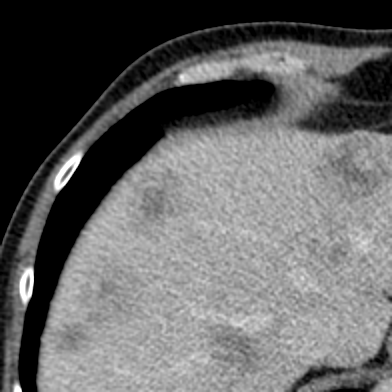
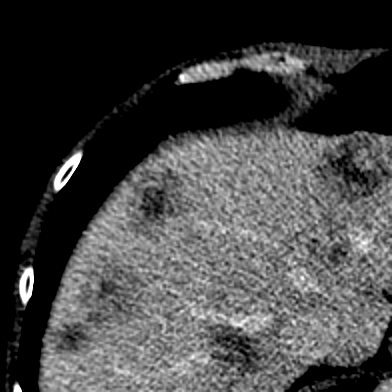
Portal venous liver CT, enlarged axial view, soft-tissue window, then liver window.
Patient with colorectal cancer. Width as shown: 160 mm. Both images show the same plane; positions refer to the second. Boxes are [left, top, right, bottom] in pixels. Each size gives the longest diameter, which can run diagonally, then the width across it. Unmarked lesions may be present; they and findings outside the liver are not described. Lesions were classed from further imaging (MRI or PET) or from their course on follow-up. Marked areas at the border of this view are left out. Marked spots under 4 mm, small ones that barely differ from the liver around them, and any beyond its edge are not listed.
Description: At least six marked areas are seen in the liver on this slice. Areas 4 and 6 join outside this slice. (1) Heterogeneous lesion, 28 x 24 mm, in the liver, within [124, 168, 177, 235]. (2) 26 x 19 mm ovoid hypoattenuating focal lesion in the liver, about 60 HU, within [208, 326, 263, 377]. (3) Hypoattenuating lesion, 25 x 18 mm, about 80 HU, in the right lobe, within [90, 272, 137, 321]. (4) Heterogeneous lesion, 21 x 16 mm, mostly 60 to 95 HU, in the left liver lobe, within [308, 214, 351, 265]. (5) Round hypoattenuating lesion, 14 x 13 mm, about 65 HU, in the right hepatic lobe, within [56, 320, 87, 353]. (6) Hypoattenuating lesion, 9 x 6 mm, in the left hepatic lobe, within [362, 288, 383, 305]. Most of area 1 measures between 50 and 90 HU, relative to about 105 HU in the background liver.
Summary: Multiple liver lesions in both lobes, up to 28 mm here.
Outcome: MRI, PET or follow-up imaging showed all of them to be benign.